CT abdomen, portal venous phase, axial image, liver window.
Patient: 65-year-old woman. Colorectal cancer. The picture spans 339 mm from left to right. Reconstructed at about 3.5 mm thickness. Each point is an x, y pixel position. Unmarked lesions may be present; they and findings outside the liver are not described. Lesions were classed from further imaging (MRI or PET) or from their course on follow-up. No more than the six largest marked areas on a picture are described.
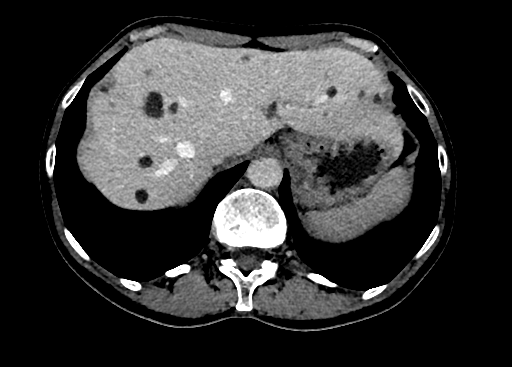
{"findings": "This slice shows ten marked liver lesions. (1) 17 by 14 mm markedly hypoattenuating lesion in the liver, at (155, 106). (2) Ovoid hypoattenuating lesion, 13 by 8 mm, about 35 HU, in the right hepatic lobe, anteriorly, subcapsular, with the slice passing through its superior margin, at (106, 86). (3) 11 by 9 mm markedly hypoattenuating lesion in the right hepatic lobe, posteriorly, about 0 HU, at (142, 196). (4) 10 by 9 mm round markedly hypoattenuating focal lesion in the right hepatic lobe, about 10 HU, at (146, 162). (5) 9 mm hypoattenuating lesion in the left liver lobe, at (332, 92). (6) Elongated hypoattenuating focal lesion, 14 by 5 mm, in the liver, at (273, 107). Lesion 5 is under 1 cm, too small to characterize on CT.", "appearance": "Lesion 1 measures about 10 HU relative to about 110 HU in the background liver. Its margin is well defined.", "impression": "Multiple liver lesions in both lobes, up to 17 mm here. All are hypoattenuating to the liver.", "outcome": "All of them proved benign."}